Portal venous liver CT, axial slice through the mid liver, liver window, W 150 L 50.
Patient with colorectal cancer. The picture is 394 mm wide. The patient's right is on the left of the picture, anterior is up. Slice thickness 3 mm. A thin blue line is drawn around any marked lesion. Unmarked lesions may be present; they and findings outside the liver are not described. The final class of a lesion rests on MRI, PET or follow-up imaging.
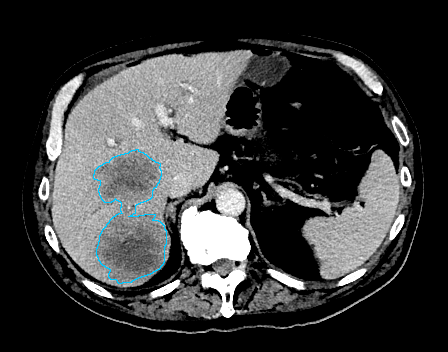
There is a heterogeneous mass lesion in the right hepatic lobe, measuring about 118 x 71 mm. Most of it measures between 30 and 55 HU, relative to about 70 HU in the background liver. On further imaging or long-term follow-up, it proved malignant.